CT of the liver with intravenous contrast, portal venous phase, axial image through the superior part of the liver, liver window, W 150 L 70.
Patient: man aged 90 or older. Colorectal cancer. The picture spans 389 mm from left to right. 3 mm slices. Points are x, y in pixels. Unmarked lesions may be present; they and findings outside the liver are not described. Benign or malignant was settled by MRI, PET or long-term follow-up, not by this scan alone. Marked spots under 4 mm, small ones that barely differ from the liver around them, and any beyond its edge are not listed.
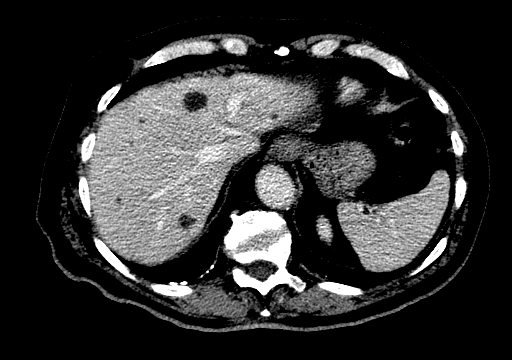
Liver: This slice shows at least five marked liver lesions. (1) Markedly hypoattenuating focal lesion, 22 by 18 mm, in the liver, at (193, 101). (2) Hypoattenuating lesion, 12 by 12 mm, in the right lobe, posteriorly, with the slice passing through its superior margin, at (186, 221). (3) Hypoattenuating lesion, 6 mm, in the right hepatic lobe, at (119, 200). (4) Hypoattenuating lesion, 5 mm, in the left lobe, at (274, 116). (5) Hypoattenuating lesion, 5 by 3 mm, in the right lobe, at (140, 120). Lesions 3, 4 and 5 are too small to characterize. Lesion 1 has about 80 HU lower attenuation than the background liver (15 versus 95 HU). Its margin is well defined.
Summary: Multiple liver lesions in both lobes, up to 22 mm here. All are hypoattenuating to the liver.
Final classification: All of them were benign.